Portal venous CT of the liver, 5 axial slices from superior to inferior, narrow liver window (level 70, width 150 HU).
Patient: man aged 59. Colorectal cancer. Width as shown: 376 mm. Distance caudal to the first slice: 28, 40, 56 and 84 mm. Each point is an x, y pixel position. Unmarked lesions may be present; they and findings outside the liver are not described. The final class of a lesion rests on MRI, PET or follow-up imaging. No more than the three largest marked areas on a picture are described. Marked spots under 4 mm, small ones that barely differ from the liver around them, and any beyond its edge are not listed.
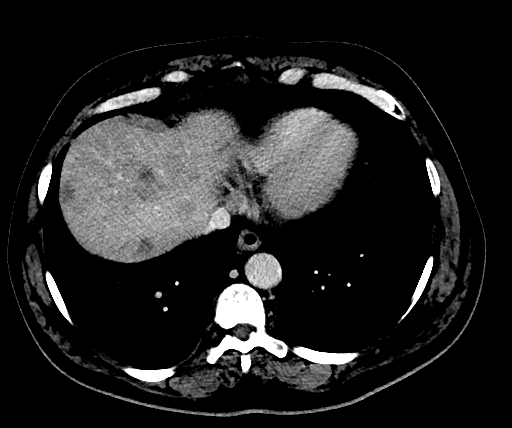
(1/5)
Three focal liver lesions are marked on this slice. (1) 22 by 10 mm hypoattenuating focal lesion in the liver, at (147, 178). (2) 16 by 10 mm oval hypoattenuating lesion in the right lobe, about 50 HU, at (69, 190). (3) 13 by 11 mm rounded hypoattenuating lesion in the right lobe, about 50 HU, at (145, 246). Lesion 1 measures about 60 HU relative to about 80 HU in the background liver. All of them proved malignant.
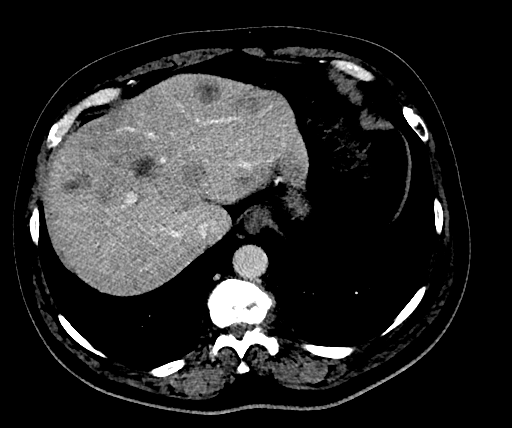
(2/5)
Four marked liver lesions are seen on this slice. (1) 20 by 16 mm hypoattenuating lesion in the left lobe, at (209, 91). (2) 17 by 15 mm round mildly hypoattenuating lesion in the liver, about 65 HU, at (196, 174). (3) Ovoid hypoattenuating lesion, 18 by 13 mm, about 35 HU, in the liver, at (147, 164). Lesion 1's attenuation is about 50 HU; the background liver is about 80 HU. All of them proved to be malignant.
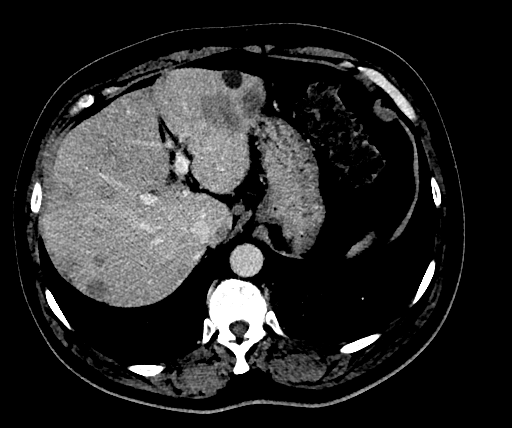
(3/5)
Seven focal liver lesions are marked on this slice. (1) 35 by 24 mm oval mildly hypoattenuating lesion in the left hepatic lobe, at (217, 110). (2) 21 by 12 mm hypoattenuating focal lesion in the left hepatic lobe, about 45 HU, at (252, 100). (3) Hypoattenuating lesion, 16 by 13 mm, about 55 HU, in the right liver lobe, posteriorly, at (98, 288). Lesion 1 measures about 60 HU relative to about 80 HU in the background liver. Those listed proved to be malignant.
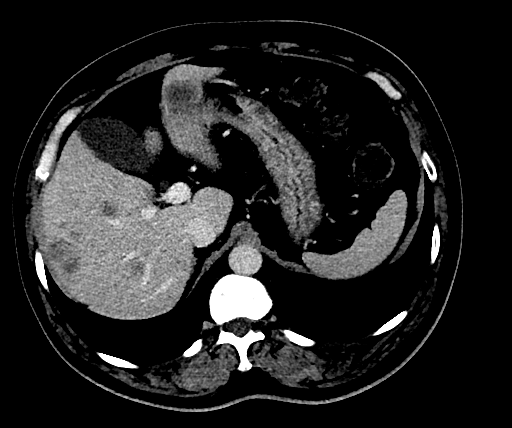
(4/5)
This slice shows at least five marked liver lesions. (1) Hypoattenuating lesion, 25 by 25 mm, in the liver, at (182, 97). (2) 30 by 21 mm oval mildly hypoattenuating lesion in the right hepatic lobe, posteriorly, about 60 HU, at (61, 250). (3) 13 by 10 mm hypoattenuating lesion in the right lobe, about 55 HU, at (110, 209). Lesion 1 has about 25 HU lower attenuation than the adjacent liver (40 versus 65 HU). All of them were classed as malignant.
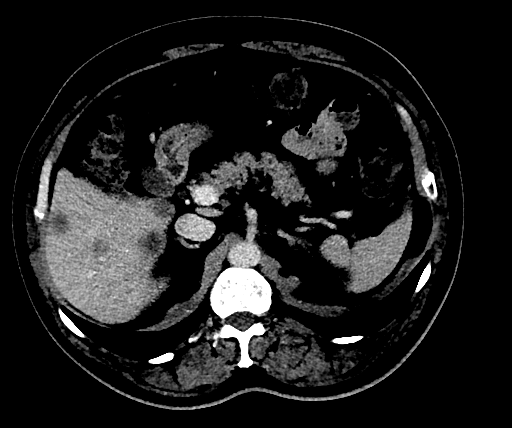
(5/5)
Four marked liver lesions are seen on this slice. (1) 18 by 16 mm rounded hypoattenuating focal lesion in the right hepatic lobe, at (151, 242). (2) 18 by 14 mm hypoattenuating focal lesion in the right lobe, about 50 HU, at (59, 222). (3) Hypoattenuating lesion, 13 by 12 mm, about 40 HU, in the right liver lobe, with the slice passing through its inferior margin, at (161, 209). Lesion 1's attenuation is about 30 HU; the background liver is about 80 HU. All of them proved to be malignant.
IMPRESSION: More than 15 liver lesions are marked in the scan in both lobes. The largest by volume has a longest axial diameter of 30 mm over all slices and a craniocaudal extent of 48 mm; its volume is about 14 mL.
Outcome: Some proved malignant and some benign.